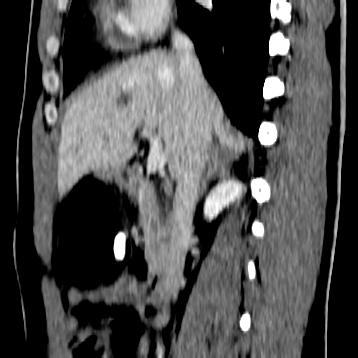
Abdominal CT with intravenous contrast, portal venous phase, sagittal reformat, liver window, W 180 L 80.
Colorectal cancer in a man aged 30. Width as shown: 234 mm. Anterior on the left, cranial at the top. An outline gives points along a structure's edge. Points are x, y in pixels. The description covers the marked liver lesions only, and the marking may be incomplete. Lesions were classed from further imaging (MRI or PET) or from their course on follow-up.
Description: Hypoattenuating lesion in the liver, about 12 by 9 mm. It has about 50 HU lower attenuation than the background liver (60 versus 110 HU). Outline: 123,89 125,89 126,92 129,92 130,95 130,100 127,106 120,106 117,100 118,95 123,91.
IMPRESSION: Hypoattenuating lesion in the liver, 12 mm on this plane.
Outcome: It was classed as benign on MRI, PET or follow-up.